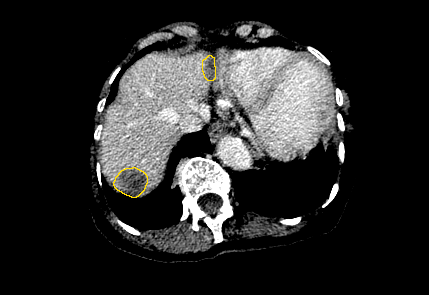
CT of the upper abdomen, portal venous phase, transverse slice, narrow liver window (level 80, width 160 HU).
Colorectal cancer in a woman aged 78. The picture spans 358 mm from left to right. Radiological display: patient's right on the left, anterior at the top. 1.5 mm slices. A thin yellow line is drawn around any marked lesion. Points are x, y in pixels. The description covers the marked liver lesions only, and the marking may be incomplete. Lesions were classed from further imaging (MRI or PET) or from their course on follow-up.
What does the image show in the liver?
This slice shows two marked liver lesions. (1) Rounded heterogeneous focal lesion, 2.8 x 2.4 cm, in the right lobe, subcapsular, at (132, 182). (2) 2.0 x 1.0 cm hypoattenuating lesion in the left lobe, about 70 HU, with the slice passing through its superior margin, at (208, 65).
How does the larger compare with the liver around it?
Lesion 1's attenuation varies from about 40 to 70 HU, relative to about 100 HU in the background liver.
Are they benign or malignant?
Both proved malignant.